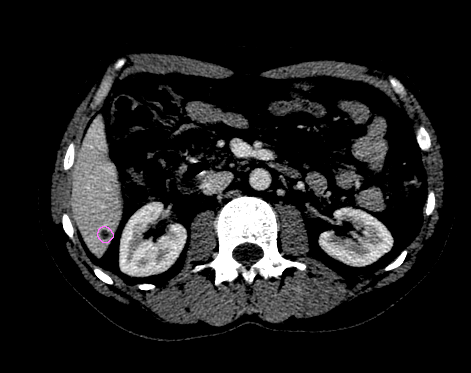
CT of the liver, portal venous phase, axial image through the inferior part of the liver, narrow liver window (level 90, width 180 HU).
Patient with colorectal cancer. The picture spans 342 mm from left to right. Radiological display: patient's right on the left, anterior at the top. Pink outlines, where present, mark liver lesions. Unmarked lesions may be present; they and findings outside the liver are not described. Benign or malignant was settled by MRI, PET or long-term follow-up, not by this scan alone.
Liver: There is a hypoattenuating focal lesion in the right liver lobe, inferiorly, posteriorly, measuring about 8 mm. It is too small to characterize on this CT alone.
Impression: Hypoattenuating focal lesion in the right liver lobe, 8 mm on this slice.
Outcome: It was classed as benign on MRI, PET or follow-up.